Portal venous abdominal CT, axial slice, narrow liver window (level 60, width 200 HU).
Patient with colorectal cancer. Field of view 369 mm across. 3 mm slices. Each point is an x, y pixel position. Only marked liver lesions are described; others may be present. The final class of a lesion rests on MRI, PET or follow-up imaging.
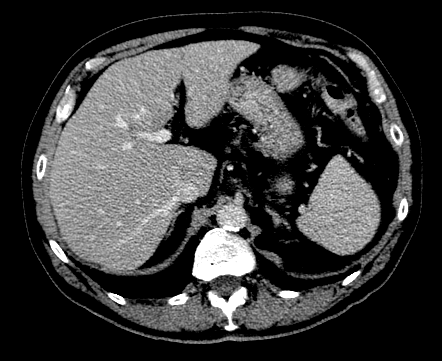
Findings: No liver lesion is outlined on this slice.